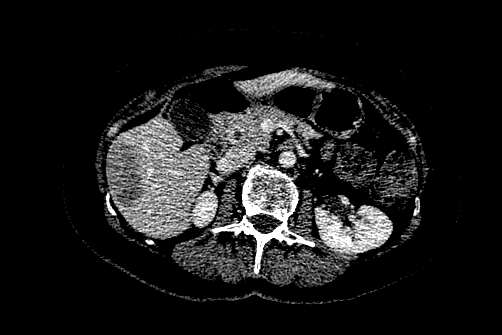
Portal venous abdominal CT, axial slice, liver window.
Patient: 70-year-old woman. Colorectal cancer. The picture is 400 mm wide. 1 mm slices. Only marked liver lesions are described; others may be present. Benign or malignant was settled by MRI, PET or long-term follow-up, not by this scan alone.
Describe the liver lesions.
An ovoid hypoattenuating mass lesion is seen in the right liver lobe; it measures about 5.2 x 2.9 cm on this slice.
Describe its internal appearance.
It measures about 75 HU relative to about 105 HU in the background liver.
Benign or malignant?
Malignant lesion.